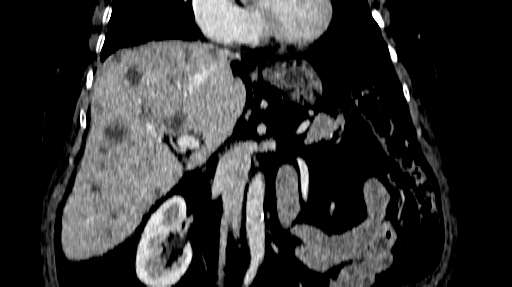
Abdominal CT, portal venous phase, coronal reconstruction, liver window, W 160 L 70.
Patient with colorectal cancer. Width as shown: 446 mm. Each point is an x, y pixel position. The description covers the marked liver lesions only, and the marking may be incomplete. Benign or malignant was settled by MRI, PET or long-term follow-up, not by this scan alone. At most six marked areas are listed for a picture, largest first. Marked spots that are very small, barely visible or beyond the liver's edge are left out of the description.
This plane shows many marked lesions scattered through the liver. (1) 2.3 x 2.1 cm round hypoattenuating lesion in the right hepatic lobe, at (117, 131). (2) Hypoattenuating lesion, 2.0 x 1.8 cm, about 40 HU, in the liver, at (174, 123). (3) 1.6 x 1.4 cm rounded hypoattenuating lesion in the right liver lobe, about 35 HU, at (134, 75). (4) 1.0 x 0.8 cm hypoattenuating focal lesion in the right lobe, at (103, 150). (5) Hypoattenuating lesion, 0.8 cm, in the right liver lobe, at (103, 164). (6) 0.8 cm hypoattenuating lesion in the right liver lobe, subcapsular, at (116, 56). Lesion 6 is too small to characterize. Lesion 1's attenuation is about 40 HU; the background liver is about 80 HU. Lesions 1, 3, 4, 5 and 6 were malignant; lesion 2 was benign.